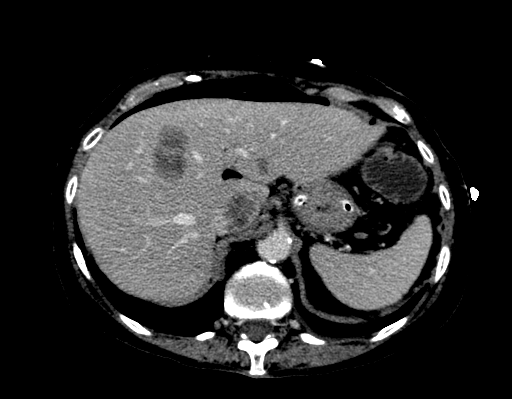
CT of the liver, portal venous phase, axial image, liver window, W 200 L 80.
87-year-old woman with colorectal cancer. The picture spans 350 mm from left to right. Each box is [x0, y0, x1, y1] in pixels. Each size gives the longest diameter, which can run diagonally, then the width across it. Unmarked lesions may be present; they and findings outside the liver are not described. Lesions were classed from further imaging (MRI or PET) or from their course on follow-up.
{"findings": "Three marked liver lesions are seen on this slice. (1) 37 x 25 mm hypoattenuating mass lesion in the liver, within [153, 128, 188, 181]. (2) Oval heterogeneous lesion, 29 x 22 mm, mostly 35 to 60 HU, in the liver, within [227, 195, 258, 231]. (3) 13 x 10 mm ovoid hypoattenuating focal lesion in the left hepatic lobe, about 55 HU, within [257, 157, 270, 175].", "appearance": "Lesion 1 has about 40 HU lower attenuation than the background liver (55 versus 95 HU).", "impression": "Three liver lesions, the largest 37 mm on this slice.", "outcome": "All of them were malignant."}